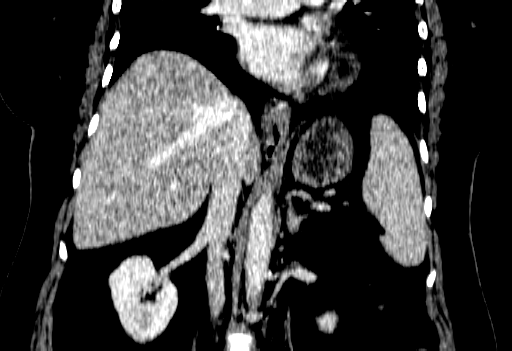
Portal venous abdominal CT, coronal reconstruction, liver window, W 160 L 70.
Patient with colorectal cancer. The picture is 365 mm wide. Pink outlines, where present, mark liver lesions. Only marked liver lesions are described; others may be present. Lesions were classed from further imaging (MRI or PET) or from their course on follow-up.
- Findings: No liver lesion was outlined on this plane. Liver attenuation is about 90 HU.